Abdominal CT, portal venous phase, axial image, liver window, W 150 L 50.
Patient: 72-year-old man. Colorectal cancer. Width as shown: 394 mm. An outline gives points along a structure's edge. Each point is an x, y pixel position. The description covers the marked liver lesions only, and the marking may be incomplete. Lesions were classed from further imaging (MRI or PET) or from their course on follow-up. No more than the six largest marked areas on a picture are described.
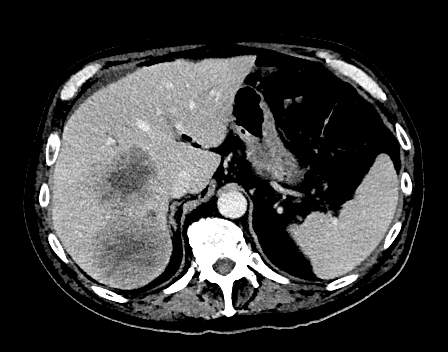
- Findings: One marked liver lesion is cut in two separate parts on this slice. (1) 73 by 66 mm heterogeneous lesion in the right hepatic lobe, outline 149,208 155,212 160,225 160,231 166,236 168,242 169,252 166,260 148,277 140,282 128,283 106,277 95,265 91,238 113,219 124,215 135,215 141,218. (2) 63 by 51 mm heterogeneous mass mostly in the right hepatic lobe, mostly 30 to 60 HU, outline 135,144 142,148 143,150 145,150 149,155 157,159 158,170 153,180 154,185 153,193 147,200 131,208 122,210 115,210 109,208 104,205 99,194 96,184 97,178 105,164 109,162 116,152 119,150 128,148.
- Appearance: Most of part 1 measures between 35 and 60 HU, relative to about 75 HU in the background liver.
- Outcome: The lesion proved malignant.